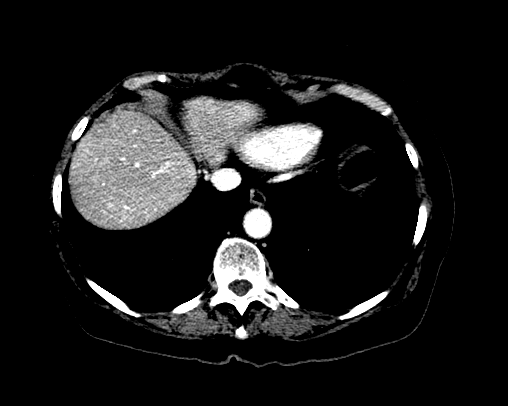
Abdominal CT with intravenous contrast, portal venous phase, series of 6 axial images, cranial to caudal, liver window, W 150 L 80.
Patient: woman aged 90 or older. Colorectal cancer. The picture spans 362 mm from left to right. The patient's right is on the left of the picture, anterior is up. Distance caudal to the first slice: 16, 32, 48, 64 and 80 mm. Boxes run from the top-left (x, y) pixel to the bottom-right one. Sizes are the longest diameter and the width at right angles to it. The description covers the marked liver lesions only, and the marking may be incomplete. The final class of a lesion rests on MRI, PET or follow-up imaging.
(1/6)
No liver lesion is outlined on this slice. The liver measures about 100 HU.
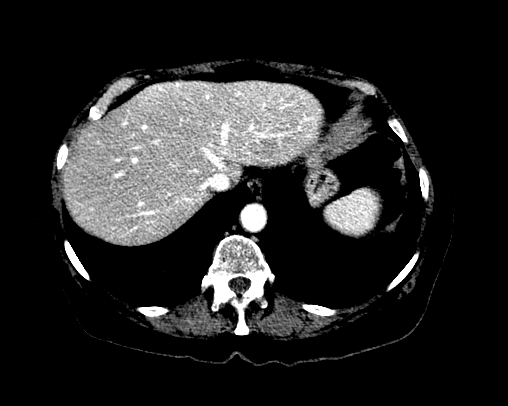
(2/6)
No liver lesion is outlined on this slice. Liver attenuation is about 105 HU.
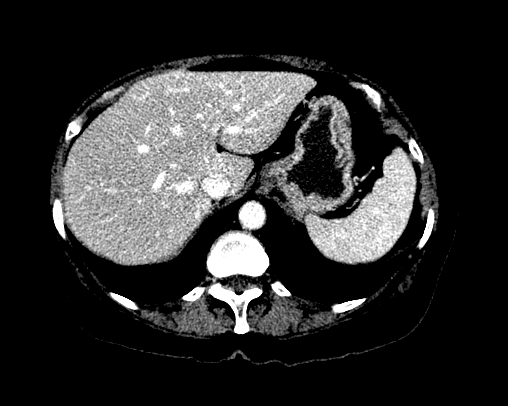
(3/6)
No focal lesion was marked in the liver shown. The liver measures about 105 HU.
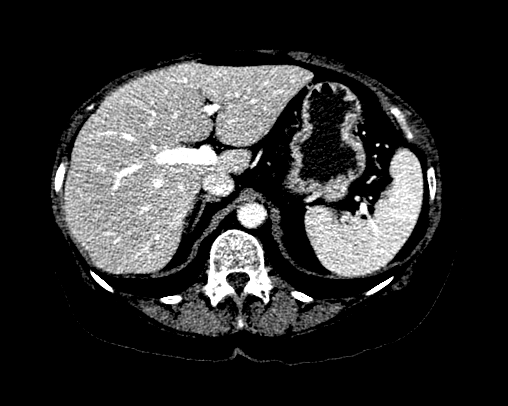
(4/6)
No liver lesion was outlined on this slice. The liver measures about 105 HU.
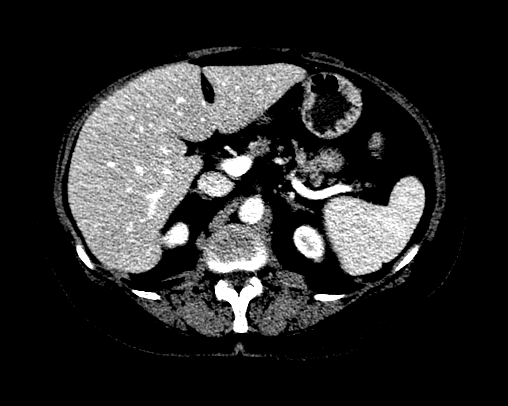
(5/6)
No liver lesion was outlined on this slice. Liver attenuation is about 110 HU.
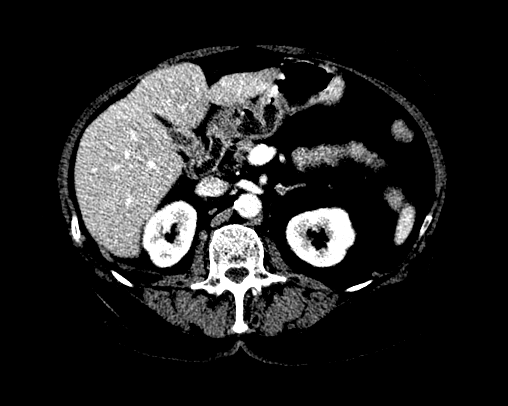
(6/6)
No focal lesion was marked in the liver shown. Liver attenuation is about 110 HU.
Summary: No focal liver lesion is marked in this scan.